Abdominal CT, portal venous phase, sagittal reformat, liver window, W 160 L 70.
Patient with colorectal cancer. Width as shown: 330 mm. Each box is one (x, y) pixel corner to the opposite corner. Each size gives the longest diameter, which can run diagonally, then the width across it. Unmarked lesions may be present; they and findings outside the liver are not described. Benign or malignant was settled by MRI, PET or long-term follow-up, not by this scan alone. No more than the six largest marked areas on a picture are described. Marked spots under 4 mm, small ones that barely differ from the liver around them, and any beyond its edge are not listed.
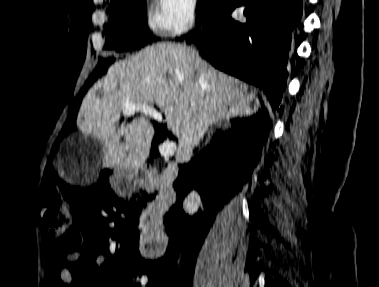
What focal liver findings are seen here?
This plane shows at least eight marked liver lesions. (1) Hypoattenuating mass, 50 x 48 mm, mainly in the left lobe, extending to the liver capsule, within (53, 133) to (102, 187). (2) 10 x 9 mm round hypoattenuating focal lesion in the left lobe, about 60 HU, within (94, 87) to (104, 95). (3) 10 x 8 mm hypoattenuating lesion in the liver, subcapsular, about 25 HU, with the plane passing through its left margin, within (246, 83) to (254, 93). (4) 10 x 7 mm ovoid hypoattenuating lesion in the liver, about 60 HU, within (191, 69) to (199, 79). (5) Hypoattenuating focal lesion, 11 x 6 mm, in the liver, within (247, 99) to (257, 107). (6) 7 mm hypoattenuating lesion in the liver, within (120, 135) to (125, 141). Lesion 6 is too small to characterize.
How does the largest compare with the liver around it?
Lesion 1 has about 65 HU lower attenuation than the background liver (20 versus 85 HU).
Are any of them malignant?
Malignant: lesions 1, 2, 3, 4 and 5. Benign: lesion 6.